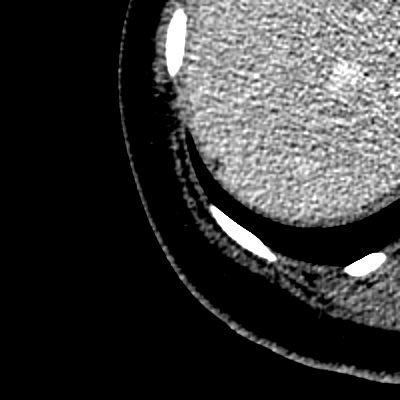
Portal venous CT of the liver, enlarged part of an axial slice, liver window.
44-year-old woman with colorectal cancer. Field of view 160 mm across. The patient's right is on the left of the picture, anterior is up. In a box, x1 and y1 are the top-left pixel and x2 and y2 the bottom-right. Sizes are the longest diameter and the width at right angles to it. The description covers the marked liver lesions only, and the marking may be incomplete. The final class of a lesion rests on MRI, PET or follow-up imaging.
Description: There is a hypoattenuating focal lesion in the right lobe, subcapsular, measuring about 0.7 x 0.5 cm. It is too small to characterize on this CT alone. Its bounding box is x1=212 y1=156 x2=225 y2=171.
Conclusion: Hypoattenuating focal lesion of 0.7 cm in the right lobe.
Outcome: On further imaging or long-term follow-up, it proved benign.